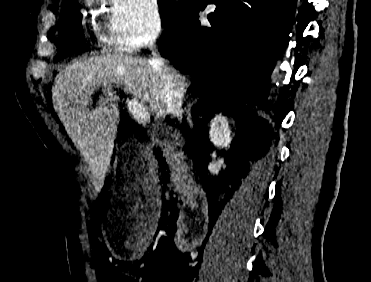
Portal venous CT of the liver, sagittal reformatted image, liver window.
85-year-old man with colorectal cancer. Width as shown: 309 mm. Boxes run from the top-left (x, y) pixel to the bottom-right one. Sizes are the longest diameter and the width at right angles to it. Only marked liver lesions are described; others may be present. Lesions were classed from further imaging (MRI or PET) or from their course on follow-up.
No focal lesion was marked in the liver shown. Liver attenuation is about 95 HU.